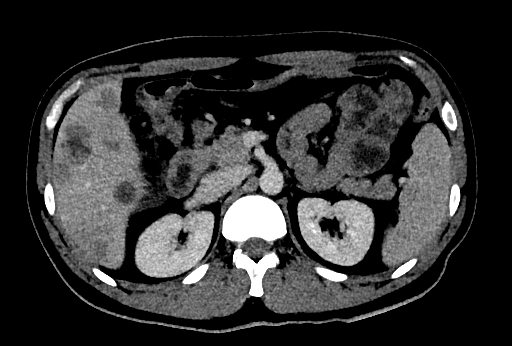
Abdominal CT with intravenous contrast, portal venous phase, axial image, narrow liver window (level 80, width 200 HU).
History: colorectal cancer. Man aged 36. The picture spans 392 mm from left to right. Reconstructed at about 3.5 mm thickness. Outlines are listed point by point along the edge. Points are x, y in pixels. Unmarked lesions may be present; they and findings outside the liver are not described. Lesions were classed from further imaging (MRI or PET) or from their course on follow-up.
This slice shows five marked areas in the liver. Some of them join outside this slice. (1) Heterogeneous mass, 4.7 x 2.6 cm, in the right hepatic lobe, outline 70,125 84,126 89,132 90,136 88,139 88,143 90,147 90,152 83,163 70,166 70,175 66,180 57,180 52,175 51,168 54,163 62,162 65,158 65,152 61,145 67,139 65,129 67,126. (2) 3.6 x 2.6 cm mildly hypoattenuating mass in the right hepatic lobe, posteriorly, outline 93,227 97,227 105,233 103,235 103,238 106,240 110,248 110,258 108,262 94,262 81,256 80,248 77,245 77,242 74,241 74,232 76,229 79,230 83,228. (3) 1.7 x 1.6 cm hypoattenuating lesion in the right lobe, outline 125,183 130,183 135,188 136,196 134,201 130,204 121,203 115,196 118,188. (4) Rounded hypoattenuating lesion, 1.6 x 1.5 cm, in the right liver lobe, anteriorly, outline 104,91 113,92 118,101 116,107 111,108 110,110 104,110 97,103 100,98 100,94. (5) Hypoattenuating lesion, 1.4 x 0.7 cm, in the right lobe, outline 104,140 118,142 119,148 117,150 109,148 103,143. Area 1 measures mostly 30 to 65 HU, relative to about 85 HU in the background liver. All of them proved to be malignant.